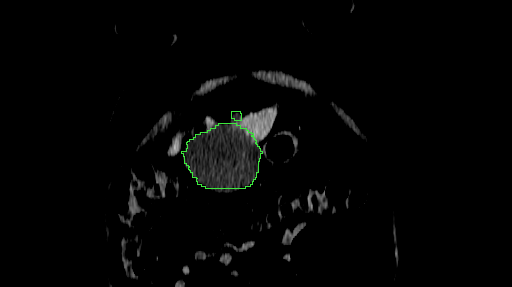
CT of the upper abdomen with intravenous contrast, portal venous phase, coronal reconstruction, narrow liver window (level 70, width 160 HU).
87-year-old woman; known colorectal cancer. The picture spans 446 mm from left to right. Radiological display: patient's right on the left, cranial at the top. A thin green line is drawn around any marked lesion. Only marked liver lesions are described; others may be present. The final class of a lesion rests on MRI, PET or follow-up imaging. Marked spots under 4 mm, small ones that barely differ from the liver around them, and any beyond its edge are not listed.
{"findings": "Lesion in the left liver lobe, extending to the liver capsule, about 7.0 x 5.6 cm.", "impression": "Lesion in the left liver lobe, up to 7.0 cm here.", "outcome": "It proved malignant."}